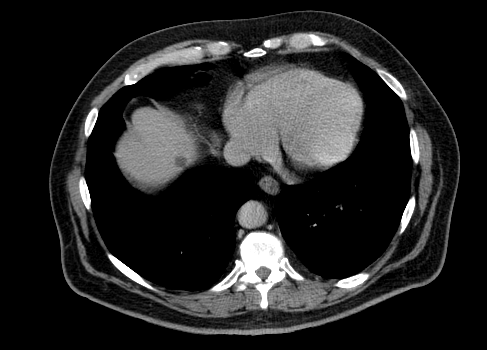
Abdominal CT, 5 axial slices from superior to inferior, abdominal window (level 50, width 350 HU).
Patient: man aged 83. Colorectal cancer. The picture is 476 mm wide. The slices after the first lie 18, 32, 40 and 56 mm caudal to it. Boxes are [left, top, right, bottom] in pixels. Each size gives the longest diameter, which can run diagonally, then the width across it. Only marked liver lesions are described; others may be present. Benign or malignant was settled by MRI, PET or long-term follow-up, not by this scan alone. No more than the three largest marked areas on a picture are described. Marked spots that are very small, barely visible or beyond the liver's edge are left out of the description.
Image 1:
This slice shows a hypoattenuating lesion of about 9 mm in the right liver lobe. It is too small to characterize. Position: [176, 157, 184, 164].
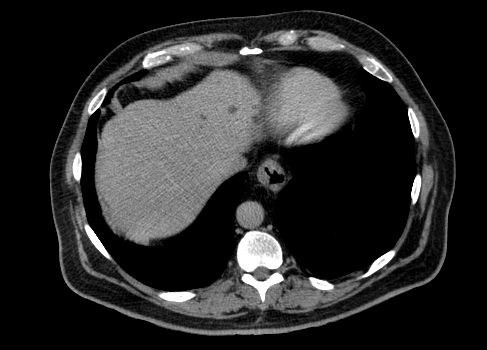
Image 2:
This slice shows at least three marked liver lesions. (1) 11 x 10 mm round markedly hypoattenuating lesion in the left hepatic lobe, within [228, 104, 238, 114]. (2) Hypoattenuating lesion, 7 x 5 mm, in the liver, within [200, 114, 206, 119]. (3) Hypoattenuating focal lesion, 4 mm, in the left hepatic lobe, within [253, 105, 256, 108]. Lesions 2 and 3 are too small to characterize. Lesion 1 measures about 15 HU relative to about 75 HU in the adjacent liver. Its margin is well defined.
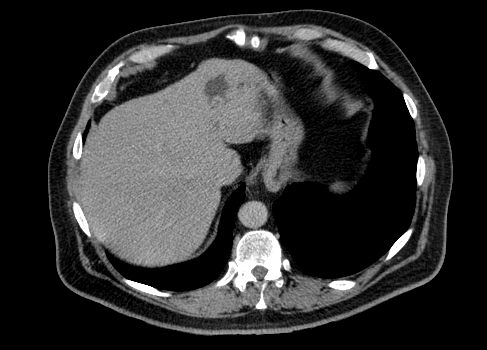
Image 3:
This slice shows at least two marked liver lesions. (1) 33 x 25 mm markedly hypoattenuating focal lesion in the liver, within [203, 74, 230, 103]. (2) 10 x 6 mm hypoattenuating lesion in the left liver lobe, within [236, 82, 244, 89]. Lesion 1 measures about 5 HU relative to about 70 HU in the background liver. It is well defined.
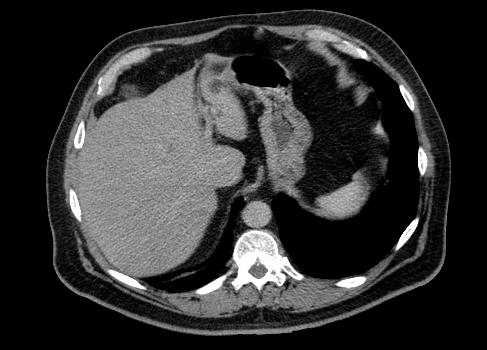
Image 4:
An oval markedly hypoattenuating lesion is seen in the liver; it measures about 16 x 12 mm on this slice. This slice passes through the inferior margin of the lesion. It has about 55 HU lower attenuation than the background liver (10 versus 65 HU). Its bounding box is [208, 77, 221, 93].
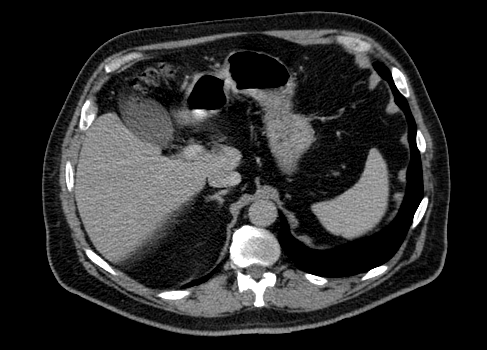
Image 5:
There is a hypoattenuating focal lesion in the liver, measuring about 4 mm. This is a slice through the inferior margin of the lesion. It is too small to characterize. Position: [218, 149, 221, 151].
Summary: These slices show seven marked liver lesions in both lobes. Over all its slices, the largest spans 28 mm transverse, 34 mm anteroposterior and 24 mm craniocaudal, volume about 6.4 mL.
Outcome: MRI, PET or follow-up imaging showed all of them to be benign.